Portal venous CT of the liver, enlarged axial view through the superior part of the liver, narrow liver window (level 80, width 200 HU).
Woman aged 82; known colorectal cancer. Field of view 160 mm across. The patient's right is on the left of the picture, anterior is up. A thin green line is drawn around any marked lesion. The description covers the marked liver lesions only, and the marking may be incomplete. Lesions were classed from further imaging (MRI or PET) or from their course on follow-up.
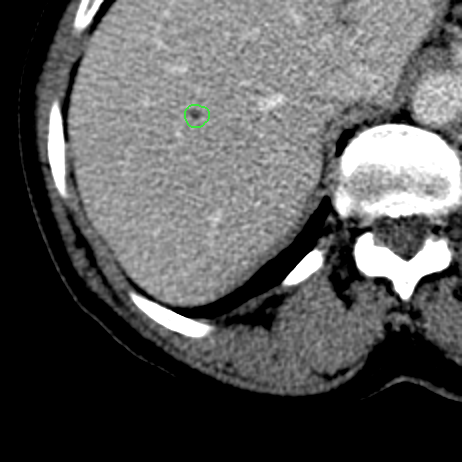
Description: There is a hypoattenuating lesion in the right hepatic lobe, measuring about 5 mm. It is under 1 cm, too small to characterize on CT.
IMPRESSION: Hypoattenuating lesion of 5 mm in the right hepatic lobe.
Outcome: On further imaging or long-term follow-up, it proved benign.